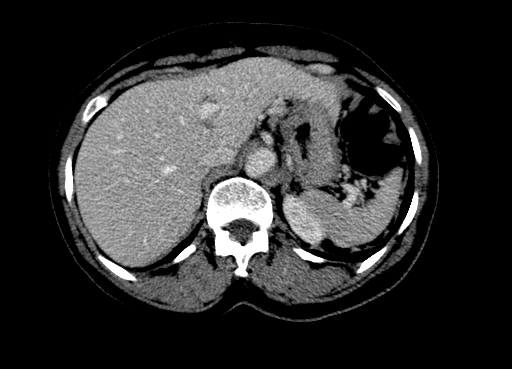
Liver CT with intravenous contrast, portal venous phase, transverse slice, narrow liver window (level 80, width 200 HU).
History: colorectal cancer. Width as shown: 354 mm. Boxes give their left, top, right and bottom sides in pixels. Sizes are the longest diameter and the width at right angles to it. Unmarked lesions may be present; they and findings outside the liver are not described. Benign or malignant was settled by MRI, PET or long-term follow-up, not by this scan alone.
Findings: A hypoattenuating lesion is seen in the liver; it measures about 4 mm on this slice. It is under 1 cm, too small to characterize on CT. It lies within left=243, top=98, right=248, bottom=101.
Conclusion: Hypoattenuating lesion in the liver, 4 mm on this slice.
Outcome: MRI, PET or follow-up imaging showed it to be benign.